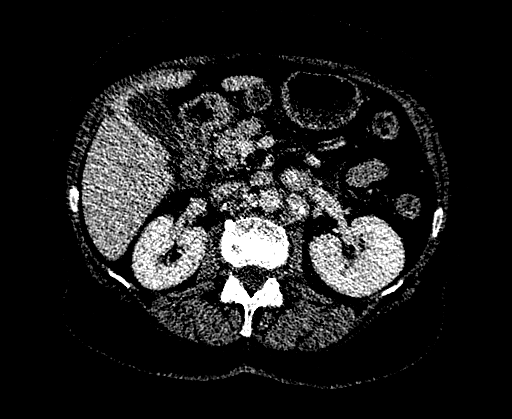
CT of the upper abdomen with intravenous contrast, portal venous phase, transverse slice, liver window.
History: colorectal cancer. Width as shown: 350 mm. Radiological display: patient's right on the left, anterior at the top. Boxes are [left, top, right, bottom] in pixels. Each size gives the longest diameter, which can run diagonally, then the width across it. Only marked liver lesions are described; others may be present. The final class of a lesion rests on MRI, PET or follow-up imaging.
{"findings": "A hypoattenuating lesion is seen in the right liver lobe, in its inferior part, anteriorly; it measures about 6 mm on this slice.", "appearance": "It is too small to characterize.", "position": "[109, 108, 115, 117].", "impression": "Hypoattenuating lesion in the right liver lobe, up to 6 mm here.", "outcome": "MRI, PET or follow-up imaging showed it to be benign."}